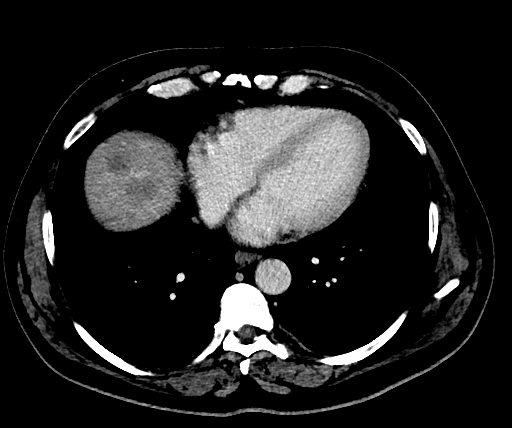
Portal venous abdominal CT, axial image through the superior part of the liver, narrow liver window (level 70, width 150 HU).
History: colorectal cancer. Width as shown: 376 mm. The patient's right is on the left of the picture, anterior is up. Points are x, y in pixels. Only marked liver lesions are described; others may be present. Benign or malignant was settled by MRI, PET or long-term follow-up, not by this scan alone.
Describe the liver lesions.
Two marked liver lesions are seen on this slice.
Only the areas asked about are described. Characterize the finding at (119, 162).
Mildly hypoattenuating lesion in the right hepatic lobe, about 24 by 19 mm. It has about 10 HU lower attenuation than the adjacent liver (55 versus 65 HU). It proved to be malignant.
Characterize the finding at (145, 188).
Mildly hypoattenuating lesion in the liver, about 22 by 17 mm. It measures about 55 HU relative to about 70 HU in the background liver. It was classed as malignant.